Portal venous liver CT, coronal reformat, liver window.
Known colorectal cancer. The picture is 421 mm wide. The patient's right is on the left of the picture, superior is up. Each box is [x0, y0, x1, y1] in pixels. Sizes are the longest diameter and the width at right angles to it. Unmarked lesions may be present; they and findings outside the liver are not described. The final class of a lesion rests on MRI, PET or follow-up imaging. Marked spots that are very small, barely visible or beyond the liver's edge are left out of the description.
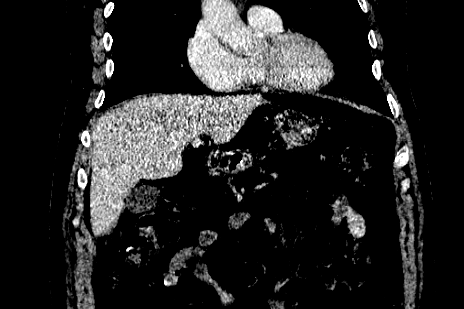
FINDINGS: No liver lesion was outlined on this plane.